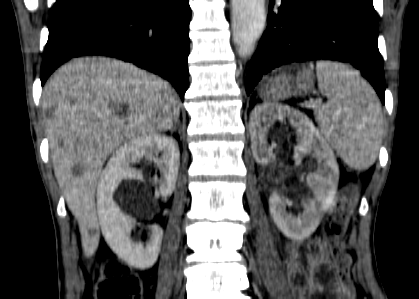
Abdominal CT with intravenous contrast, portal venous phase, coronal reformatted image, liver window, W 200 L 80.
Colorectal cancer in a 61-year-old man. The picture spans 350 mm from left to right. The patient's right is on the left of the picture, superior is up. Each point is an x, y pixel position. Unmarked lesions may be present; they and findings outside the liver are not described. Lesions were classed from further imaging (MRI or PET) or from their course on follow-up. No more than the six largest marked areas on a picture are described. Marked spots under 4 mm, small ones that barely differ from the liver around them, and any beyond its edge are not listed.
{"findings": "At least four marked liver lesions are seen on this plane. (1) Hypoattenuating lesion, 18 by 12 mm, in the right lobe, with the plane passing through its anterior margin, at (121, 109). (2) 11 by 11 mm round hypoattenuating lesion in the right liver lobe, at (78, 169). (3) Hypoattenuating lesion, 10 by 9 mm, in the right hepatic lobe, at (49, 112). (4) 7 mm hypoattenuating lesion in the right lobe, at (93, 230).", "appearance": "Lesion 1 measures about 45 HU relative to about 90 HU in the background liver.", "impression": "Multiple liver lesions in the right lobe, up to 18 mm here. All are hypoattenuating to the liver.", "outcome": "All of them were malignant."}